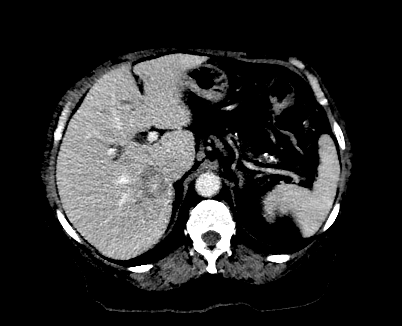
Abdominal CT with intravenous contrast, portal venous phase, three planes through one lesion, liver window, W 160 L 60.
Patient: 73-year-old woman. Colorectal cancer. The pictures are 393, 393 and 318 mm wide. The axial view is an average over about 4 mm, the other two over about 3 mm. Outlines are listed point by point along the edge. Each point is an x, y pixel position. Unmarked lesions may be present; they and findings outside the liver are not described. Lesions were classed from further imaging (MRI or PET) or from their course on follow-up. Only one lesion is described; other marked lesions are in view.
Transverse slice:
This slice shows a heterogeneous lesion of about 36 by 28 mm in the liver. It measures mostly 55 to 80 HU, relative to about 80 HU in the background liver. Its outline runs through (148, 165) (152, 165) (156, 167) (158, 170) (161, 171) (165, 180) (169, 183) (170, 193) (167, 196) (153, 198) (145, 196) (143, 194) (143, 191) (141, 189) (142, 184) (141, 177).
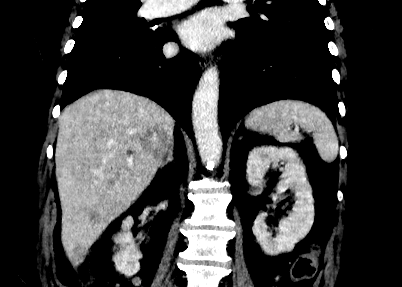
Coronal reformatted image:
35 by 31 mm. Its outline runs through (153, 124) (160, 125) (161, 127) (165, 128) (165, 130) (170, 134) (169, 148) (164, 157) (161, 158) (155, 157) (150, 151) (148, 151) (147, 149) (144, 148) (143, 143) (140, 139) (140, 137) (142, 136) (142, 134) (146, 130) (146, 128).
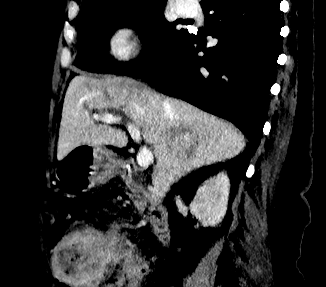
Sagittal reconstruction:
39 by 31 mm. Outline: (181, 122) (191, 125) (195, 133) (198, 134) (198, 143) (195, 147) (194, 154) (191, 157) (187, 157) (187, 155) (184, 153) (177, 153) (175, 149) (170, 148) (168, 145) (169, 140) (166, 136) (165, 128) (169, 125) (180, 124).
Summary: The lesion has a longest axial diameter of 36 mm over all slices and a craniocaudal extent of 36 mm; its volume is about 15 mL.
Outcome: It was classed as benign on MRI, PET or follow-up.